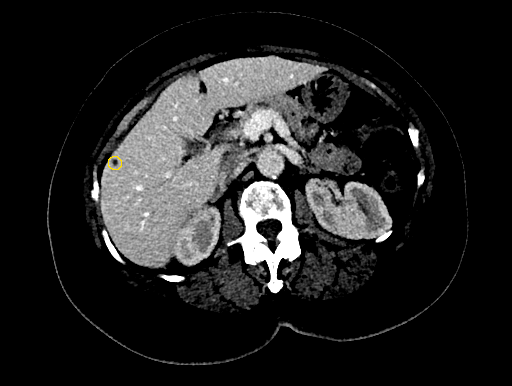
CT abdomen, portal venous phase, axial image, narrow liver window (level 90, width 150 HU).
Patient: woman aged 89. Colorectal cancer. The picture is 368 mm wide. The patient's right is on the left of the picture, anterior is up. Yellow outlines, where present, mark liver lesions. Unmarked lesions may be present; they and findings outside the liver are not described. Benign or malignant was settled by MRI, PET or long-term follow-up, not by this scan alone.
This slice shows a hypoattenuating lesion of about 0.6 cm in the right liver lobe. It is too small to characterize on this CT alone. It was classed as benign on MRI, PET or follow-up.